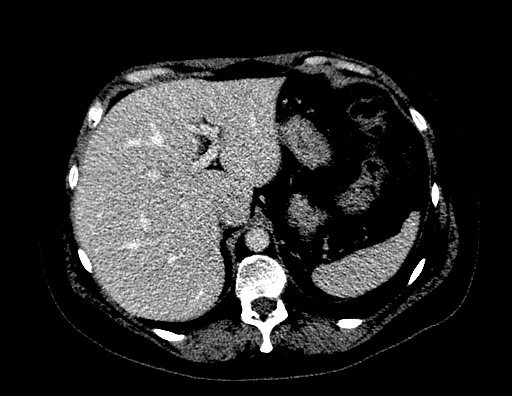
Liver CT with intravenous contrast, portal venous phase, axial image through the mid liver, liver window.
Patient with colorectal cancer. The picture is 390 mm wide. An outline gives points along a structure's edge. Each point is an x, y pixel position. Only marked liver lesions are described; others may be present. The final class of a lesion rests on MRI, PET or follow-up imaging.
Hypoattenuating focal lesion in the liver, about 8 by 5 mm. It is too small to characterize. Outline: 209,249 213,250 213,252 211,256 207,258 206,253. It was classed as malignant on MRI, PET or follow-up.